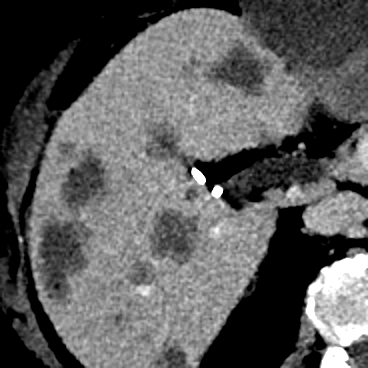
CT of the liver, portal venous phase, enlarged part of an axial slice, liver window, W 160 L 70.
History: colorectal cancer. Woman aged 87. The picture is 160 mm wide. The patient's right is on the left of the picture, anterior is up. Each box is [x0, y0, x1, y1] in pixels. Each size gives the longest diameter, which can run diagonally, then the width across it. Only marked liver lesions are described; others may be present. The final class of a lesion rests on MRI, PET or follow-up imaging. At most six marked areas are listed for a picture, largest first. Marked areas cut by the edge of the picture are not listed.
This slice shows at least eight marked areas in the liver. Areas 1 and 2 are parts of one outlined lesion. (1) Hypoattenuating lesion, 34 by 22 mm, in the right liver lobe, within [40, 222, 87, 297]. (2) Hypoattenuating lesion, 32 by 24 mm, about 35 HU, in the right lobe, within [60, 142, 109, 213]. (3) Hypoattenuating lesion, 30 by 24 mm, about 35 HU, in the liver, within [206, 44, 271, 95]. (4) 22 by 21 mm round hypoattenuating lesion in the right hepatic lobe, about 40 HU, within [152, 212, 197, 261]. (5) 15 by 11 mm ovoid hypoattenuating lesion in the right lobe, about 40 HU, within [152, 128, 177, 157]. (6) 10 by 8 mm mildly hypoattenuating lesion in the liver, about 65 HU, within [182, 58, 199, 77]. Area 1 has about 50 HU lower attenuation than the background liver (30 versus 80 HU). All of them were classed as malignant.